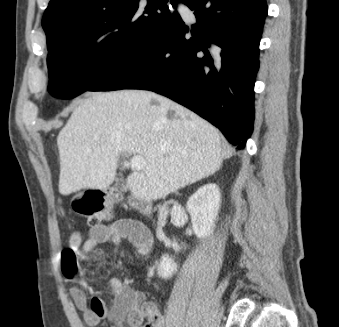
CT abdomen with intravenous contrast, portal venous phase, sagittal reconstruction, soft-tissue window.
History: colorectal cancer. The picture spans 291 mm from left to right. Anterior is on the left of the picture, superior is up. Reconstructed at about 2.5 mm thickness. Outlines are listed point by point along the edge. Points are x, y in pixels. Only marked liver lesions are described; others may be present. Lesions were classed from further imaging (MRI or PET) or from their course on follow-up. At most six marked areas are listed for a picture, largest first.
{"findings": "This plane shows two marked liver lesions. (1) Oval hypoattenuating focal lesion, 1.4 x 1.0 cm, in the right lobe, outline 169,105 175,109 177,119 167,118 166,111. (2) Hypoattenuating lesion, 1.1 x 1.0 cm, about 85 HU, in the right liver lobe, subcapsular, outline 153,95 157,95 159,97 161,100 160,104 162,105 150,105 151,104 150,100.", "appearance": "Lesion 1's attenuation is about 60 HU; the background liver is about 145 HU. It is well defined.", "impression": "Two liver lesions in the right lobe, the larger 1.4 cm on this plane.", "outcome": "Both proved benign."}